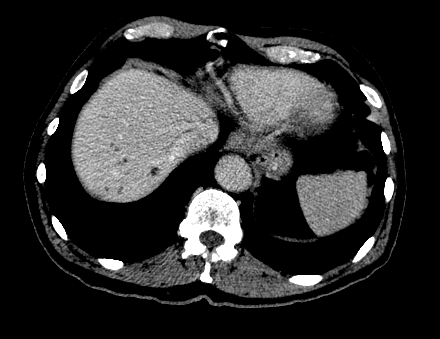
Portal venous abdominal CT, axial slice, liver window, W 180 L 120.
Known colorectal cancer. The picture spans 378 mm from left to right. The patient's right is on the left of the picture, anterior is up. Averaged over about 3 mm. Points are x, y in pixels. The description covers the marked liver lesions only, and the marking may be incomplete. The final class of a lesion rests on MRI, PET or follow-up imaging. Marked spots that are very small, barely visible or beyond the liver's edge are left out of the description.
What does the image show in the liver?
At least four marked liver lesions are seen on this slice. (1) Hypoattenuating lesion, 10 by 9 mm, in the right liver lobe, at (155, 171). (2) Hypoattenuating lesion, 11 by 6 mm, in the right hepatic lobe, at (123, 160). (3) 7 mm hypoattenuating focal lesion in the right liver lobe, at (106, 189). (4) Hypoattenuating lesion, 7 mm, in the right lobe, at (117, 148). Lesions 3 and 4 are too small to characterize on this CT alone.
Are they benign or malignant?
All of them were benign.